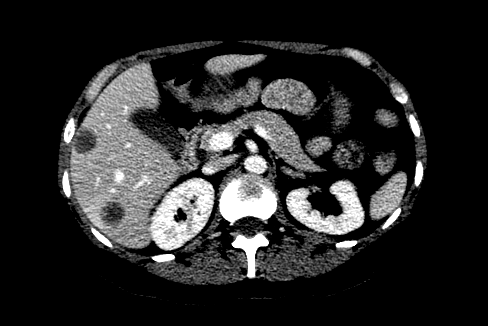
CT abdomen with intravenous contrast, portal venous phase, axial, coronal and sagittal views through a lesion, liver window.
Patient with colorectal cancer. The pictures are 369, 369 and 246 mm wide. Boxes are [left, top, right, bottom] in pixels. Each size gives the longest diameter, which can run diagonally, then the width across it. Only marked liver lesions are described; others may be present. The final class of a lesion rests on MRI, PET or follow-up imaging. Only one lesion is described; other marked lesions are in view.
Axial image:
There is a round hypoattenuating focal lesion in the right lobe, measuring about 20 x 17 mm. Its attenuation is about 55 HU; the background liver is about 105 HU. Position: [74, 128, 97, 154].
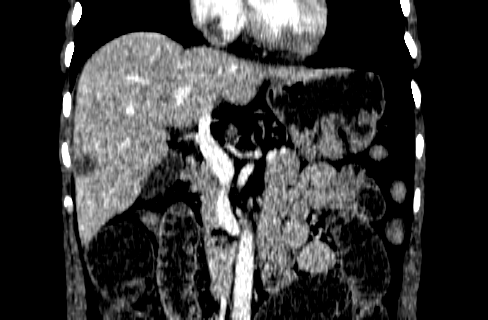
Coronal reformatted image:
18 x 17 mm. Position: [75, 151, 97, 174].
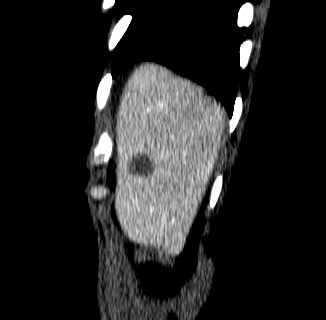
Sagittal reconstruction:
20 x 18 mm. Position: [128, 151, 154, 174].
Summary: Over all its slices, the lesion spans 18 mm transverse, 20 mm anteroposterior and 18 mm craniocaudal, volume about 3.1 mL.
Result of further work-up: Malignant.